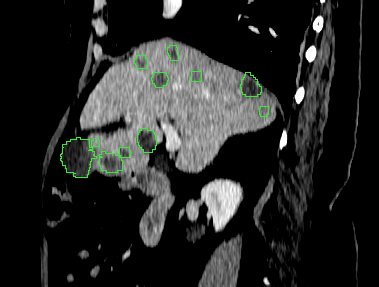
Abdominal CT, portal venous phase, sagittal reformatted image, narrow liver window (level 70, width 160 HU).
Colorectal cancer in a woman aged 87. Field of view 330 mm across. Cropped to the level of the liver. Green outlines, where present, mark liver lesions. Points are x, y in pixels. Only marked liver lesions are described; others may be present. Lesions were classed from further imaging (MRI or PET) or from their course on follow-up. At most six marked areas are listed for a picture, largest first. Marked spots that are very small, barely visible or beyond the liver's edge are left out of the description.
{"findings": "At least nine marked areas are seen in the liver on this plane. Areas 1 and 2 join outside this plane. (1) Markedly hypoattenuating focal lesion, 35 x 30 mm, mainly in the left lobe, subcapsular, with the plane passing through its right margin, at (76, 157). (2) 22 x 16 mm hypoattenuating lesion in the liver, about 40 HU, with the plane passing through its right margin, at (110, 162). (3) 21 x 15 mm hypoattenuating lesion in the liver, subcapsular, about 25 HU, at (146, 139). (4) Ovoid hypoattenuating lesion, 21 x 16 mm, about 25 HU, in the right lobe, subcapsular, at (249, 85). (5) Round hypoattenuating focal lesion, 13 x 13 mm, about 45 HU, in the liver, at (160, 79). (6) 14 x 8 mm ovoid hypoattenuating lesion in the liver, about 40 HU, at (172, 51).", "appearance": "Area 1 measures about 15 HU relative to about 85 HU in the background liver.", "impression": "Multiple liver lesions, up to 35 mm here. All are hypoattenuating to the liver.", "outcome": "Malignant: areas 1, 2, 4, 5 and 6. Benign: area 3."}